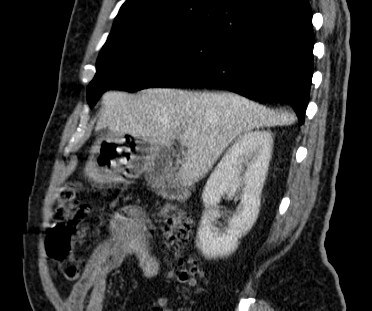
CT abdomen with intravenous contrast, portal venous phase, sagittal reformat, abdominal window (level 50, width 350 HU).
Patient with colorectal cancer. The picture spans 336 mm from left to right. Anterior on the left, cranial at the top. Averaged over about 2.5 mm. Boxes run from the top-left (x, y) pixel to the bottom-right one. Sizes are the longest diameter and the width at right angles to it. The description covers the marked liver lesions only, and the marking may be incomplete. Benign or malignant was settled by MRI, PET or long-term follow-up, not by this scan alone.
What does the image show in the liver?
No liver lesion was outlined on this plane.